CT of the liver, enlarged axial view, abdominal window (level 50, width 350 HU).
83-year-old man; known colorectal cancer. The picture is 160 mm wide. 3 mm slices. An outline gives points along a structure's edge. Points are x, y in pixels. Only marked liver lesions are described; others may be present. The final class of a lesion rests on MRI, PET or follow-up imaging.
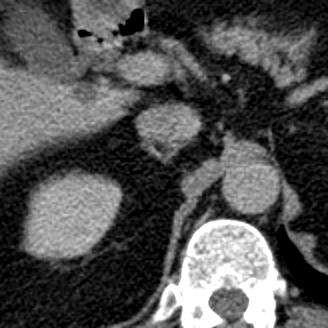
This slice shows a markedly hypoattenuating focal lesion of about 13 by 10 mm in the right hepatic lobe, in its inferior part, subcapsular. Its attenuation is about 20 HU; the background liver is about 75 HU. Its margin is well defined. Its edge follows (78, 84) (87, 84) (95, 88) (93, 90) (95, 93) (87, 103) (76, 101) (68, 91) (72, 86). It proved to be benign.